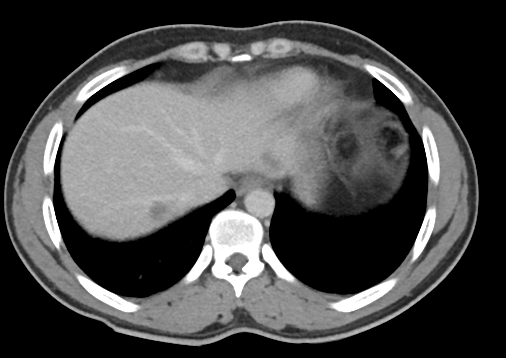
Portal venous abdominal CT, axial, coronal and sagittal views through a lesion, soft-tissue window, W 400 L 40.
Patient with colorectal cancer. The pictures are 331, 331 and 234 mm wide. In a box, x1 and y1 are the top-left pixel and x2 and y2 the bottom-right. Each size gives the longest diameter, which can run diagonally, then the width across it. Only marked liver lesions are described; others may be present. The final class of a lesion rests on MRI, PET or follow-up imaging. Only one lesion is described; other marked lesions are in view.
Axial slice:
A hypoattenuating focal lesion is seen in the liver; it measures about 16 x 10 mm on this slice. Its attenuation is about 60 HU; the background liver is about 100 HU. Its bounding box is x1=261 y1=151 x2=281 y2=171.
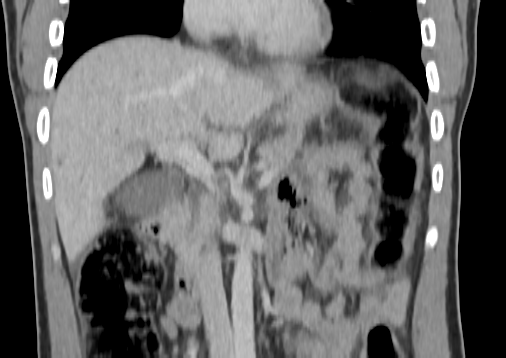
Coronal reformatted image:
14 x 13 mm. It lies within x1=261 y1=70 x2=280 y2=88.
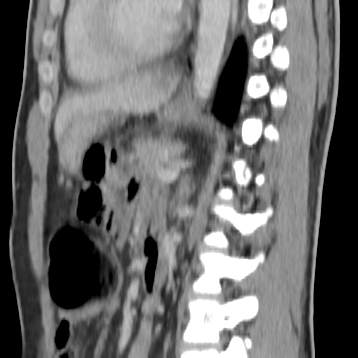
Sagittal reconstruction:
14 x 13 mm. Position: x1=152 y1=70 x2=171 y2=88.
Conclusion: The lesion has a longest axial diameter of 16 mm over all slices and a craniocaudal extent of 12 mm; its volume is about 1.2 mL.
Outcome: MRI, PET or follow-up imaging showed it to be benign.